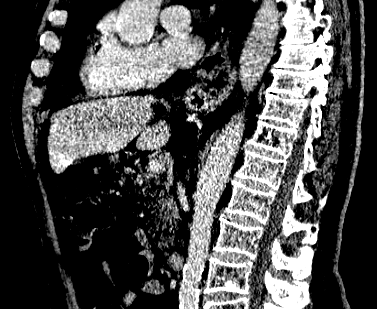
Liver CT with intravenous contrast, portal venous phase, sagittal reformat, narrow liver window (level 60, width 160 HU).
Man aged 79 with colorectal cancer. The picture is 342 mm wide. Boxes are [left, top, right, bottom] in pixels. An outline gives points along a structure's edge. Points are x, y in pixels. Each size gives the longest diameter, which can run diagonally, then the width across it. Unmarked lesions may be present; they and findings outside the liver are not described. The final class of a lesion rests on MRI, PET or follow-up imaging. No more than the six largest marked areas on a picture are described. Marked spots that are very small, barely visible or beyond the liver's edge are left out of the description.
Description: No liver lesion was outlined on this plane.